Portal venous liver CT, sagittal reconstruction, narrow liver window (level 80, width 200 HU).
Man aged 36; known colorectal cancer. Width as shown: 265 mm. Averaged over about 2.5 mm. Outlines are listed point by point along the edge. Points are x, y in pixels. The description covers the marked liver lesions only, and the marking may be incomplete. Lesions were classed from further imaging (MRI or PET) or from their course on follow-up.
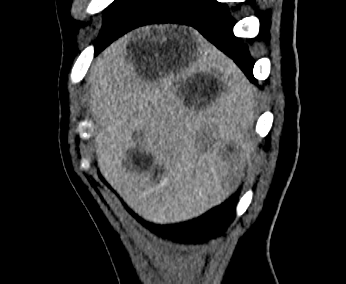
- Findings: Five marked areas of partly confluent liver lesions are seen on this plane. (1) Heterogeneous mass, 83 by 56 mm, in the right lobe, extending to the liver capsule, outline 165,20 177,20 178,24 190,25 198,34 199,46 195,59 188,67 189,72 211,71 214,67 222,75 224,87 219,95 200,109 190,109 176,95 174,74 146,81 127,62 126,44 131,34 137,28 164,24. (2) 37 by 26 mm heterogeneous mass lesion in the right hepatic lobe, mostly 20 to 50 HU, outline 129,146 142,146 143,149 153,152 154,156 159,161 163,161 165,168 160,181 151,181 142,173 128,171 123,164 123,160 125,159 125,150 128,149. (3) 37 by 25 mm lobulated or irregular hypoattenuating mass in the right liver lobe, posteriorly, outline 229,141 234,141 235,143 240,144 240,165 245,166 246,168 245,173 235,185 235,187 223,187 222,184 222,177 225,172 228,171 228,168 230,166 228,164 228,161 222,159 220,156 219,149 220,144 228,143. (4) Rounded hypoattenuating focal lesion, 17 by 15 mm, in the right lobe, outline 209,127 213,130 213,134 216,136 217,140 213,148 200,149 199,144 196,142 196,138 201,134 202,130 208,129. (5) Hypoattenuating lesion, 10 by 9 mm, in the right liver lobe, outline 136,129 144,130 144,135 140,138 140,140 137,140 137,138 132,135 132,133.
- Appearance: Most of area 1 measures between 20 and 45 HU, relative to about 85 HU in the background liver.
- Impression: Multiple liver lesions in the right lobe, up to 83 mm here.
- Outcome: All of them were malignant.